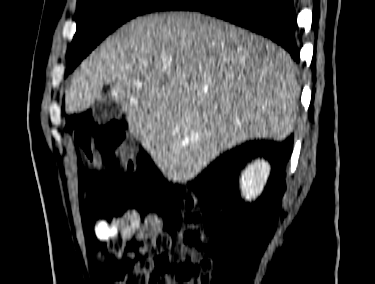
CT of the upper abdomen, portal venous phase, sagittal reformat, liver window.
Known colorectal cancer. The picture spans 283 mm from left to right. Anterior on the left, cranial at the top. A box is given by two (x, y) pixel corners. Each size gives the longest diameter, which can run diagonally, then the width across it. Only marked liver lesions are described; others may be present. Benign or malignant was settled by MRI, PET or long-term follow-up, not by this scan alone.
FINDINGS: There is a hypoattenuating lesion in the right liver lobe, measuring about 0.8 x 0.6 cm. Location on the image: (102, 85)-(109, 92).
IMPRESSION: Hypoattenuating lesion in the right liver lobe, 0.8 cm on this plane.
Outcome: MRI, PET or follow-up imaging showed it to be benign.